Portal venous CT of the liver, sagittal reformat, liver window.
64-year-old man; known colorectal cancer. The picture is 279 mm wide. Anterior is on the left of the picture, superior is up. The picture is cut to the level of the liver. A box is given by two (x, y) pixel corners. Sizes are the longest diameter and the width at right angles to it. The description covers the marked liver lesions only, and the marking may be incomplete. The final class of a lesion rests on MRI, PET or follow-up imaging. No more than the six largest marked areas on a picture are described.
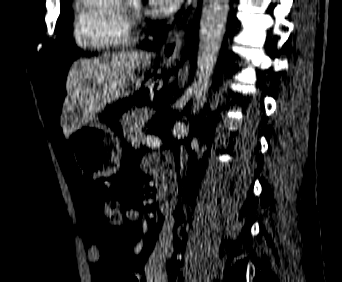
Liver: This plane shows six marked areas in the liver. Some of them are parts of one outlined lesion. (1) Oval hypoattenuating lesion, 24 by 18 mm, in the left liver lobe, subcapsular, within (62, 100)-(84, 126). (2) 14 by 10 mm ovoid hypoattenuating lesion in the left hepatic lobe, within (84, 76)-(100, 87). (3) 14 by 9 mm oval hypoattenuating lesion in the left liver lobe, within (97, 54)-(112, 63). (4) 12 by 10 mm rounded hypoattenuating focal lesion in the left hepatic lobe, with the plane passing through its left margin, within (134, 64)-(147, 77). (5) 10 by 8 mm hypoattenuating lesion in the left lobe, with the plane passing through its left margin, within (124, 83)-(134, 90). (6) Hypoattenuating lesion, 8 mm, in the left liver lobe, subcapsular, within (74, 59)-(81, 68). Area 1's attenuation is about 70 HU; the background liver is about 95 HU.
IMPRESSION: Multiple liver lesions in the left lobe, up to 24 mm here. All are hypoattenuating to the liver.
Outcome: MRI, PET or follow-up imaging showed all of them to be benign.